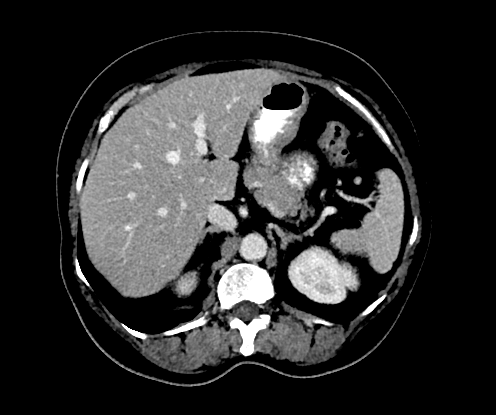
CT of the liver with intravenous contrast, portal venous phase, transverse slice, liver window.
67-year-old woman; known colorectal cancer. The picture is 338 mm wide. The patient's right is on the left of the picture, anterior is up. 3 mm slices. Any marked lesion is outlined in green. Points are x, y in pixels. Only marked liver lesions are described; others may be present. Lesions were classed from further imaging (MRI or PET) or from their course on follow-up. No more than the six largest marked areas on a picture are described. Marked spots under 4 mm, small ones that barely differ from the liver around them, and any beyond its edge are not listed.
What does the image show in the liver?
No liver lesion is outlined on this slice. The liver measures about 85 HU.